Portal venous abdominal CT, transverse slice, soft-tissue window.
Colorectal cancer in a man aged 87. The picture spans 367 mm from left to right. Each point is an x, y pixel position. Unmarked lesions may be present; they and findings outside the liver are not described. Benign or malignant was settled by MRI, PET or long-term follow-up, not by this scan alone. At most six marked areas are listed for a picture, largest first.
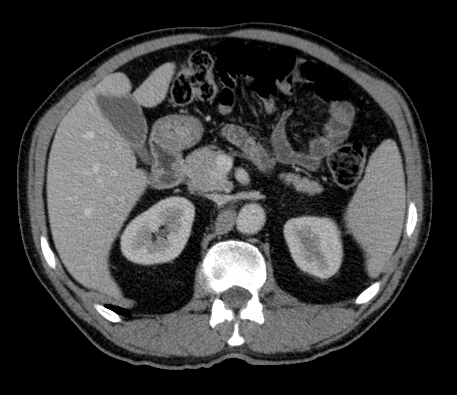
Description: No liver lesion was outlined on this slice. The liver measures about 95 HU.